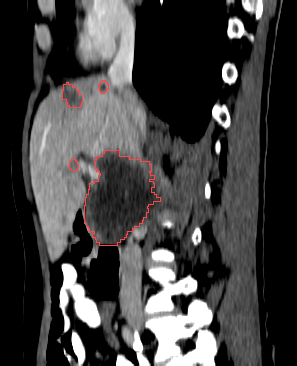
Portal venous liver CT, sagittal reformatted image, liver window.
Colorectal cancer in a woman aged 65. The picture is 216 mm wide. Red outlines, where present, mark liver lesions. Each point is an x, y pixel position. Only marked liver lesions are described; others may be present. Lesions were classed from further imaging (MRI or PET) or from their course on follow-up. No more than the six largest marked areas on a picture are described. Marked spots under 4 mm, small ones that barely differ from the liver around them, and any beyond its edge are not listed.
This plane shows at least three marked areas in the liver. Areas 1 and 2 join outside this plane. (1) 7.0 x 5.6 cm hypoattenuating lesion in the liver, extending to the liver capsule, at (118, 202). (2) Hypoattenuating lesion, 1.9 x 1.1 cm, about 65 HU, in the liver, at (74, 100). (3) Hypoattenuating focal lesion, 0.6 x 0.3 cm, in the liver, at (103, 86). Area 3 is under 1 cm, too small to characterize on CT. Area 1 has about 70 HU lower attenuation than the background liver (35 versus 105 HU). Malignant: areas 1 and 2. Benign: area 3.